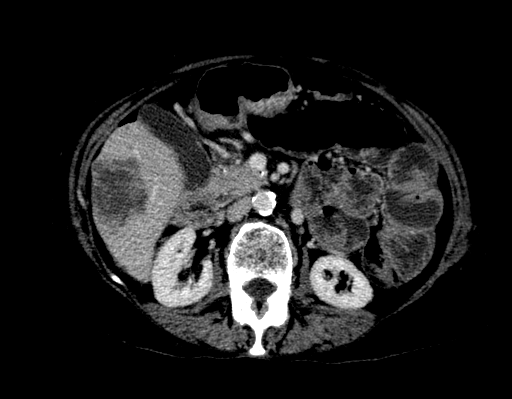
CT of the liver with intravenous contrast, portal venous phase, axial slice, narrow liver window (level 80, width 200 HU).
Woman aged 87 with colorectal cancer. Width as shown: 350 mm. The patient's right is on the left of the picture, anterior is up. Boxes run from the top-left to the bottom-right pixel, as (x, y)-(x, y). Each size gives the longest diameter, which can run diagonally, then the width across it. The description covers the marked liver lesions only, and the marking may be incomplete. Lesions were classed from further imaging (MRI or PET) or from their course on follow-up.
Heterogeneous lesion in the right lobe, extending to the liver capsule, about 54 x 43 mm. It measures mostly 30 to 65 HU, relative to about 95 HU in the background liver. Its bounding box is (93, 159)-(147, 234). MRI, PET or follow-up imaging showed it to be malignant.